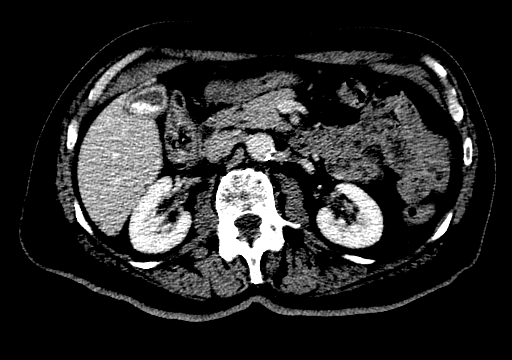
CT of the liver, portal venous phase, transverse slice through the mid liver, narrow liver window (level 70, width 150 HU).
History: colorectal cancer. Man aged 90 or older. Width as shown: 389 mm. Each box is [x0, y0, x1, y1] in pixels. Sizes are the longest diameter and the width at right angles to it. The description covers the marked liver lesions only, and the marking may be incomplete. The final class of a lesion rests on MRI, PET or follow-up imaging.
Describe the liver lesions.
A hypoattenuating lesion is seen in the right hepatic lobe, posteriorly, subcapsular; it measures about 8 x 5 mm on this slice.
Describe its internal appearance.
It is too small to characterize.
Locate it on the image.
Location on the image: [95, 220, 102, 228].
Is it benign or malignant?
MRI, PET or follow-up imaging showed it to be benign.